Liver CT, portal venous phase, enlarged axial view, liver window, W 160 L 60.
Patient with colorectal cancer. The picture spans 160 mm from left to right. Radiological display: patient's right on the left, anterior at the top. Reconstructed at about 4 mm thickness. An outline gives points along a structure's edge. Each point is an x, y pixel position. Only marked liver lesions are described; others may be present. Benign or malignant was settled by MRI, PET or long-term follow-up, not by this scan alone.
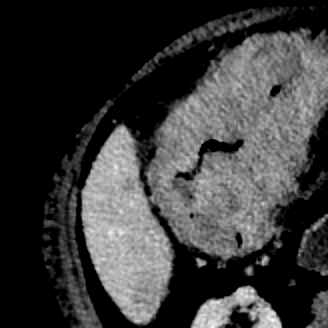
Two focal liver lesions are marked on this slice. (1) Mildly hypoattenuating lesion, 20 x 15 mm, in the right lobe, outline 138,272 155,272 161,278 161,293 153,307 136,307 130,299 132,282. (2) 8 x 6 mm hypoattenuating lesion in the right liver lobe, outline 126,178 133,180 133,191 129,193 122,189 122,182. Lesion 2 is too small to characterize on this CT alone. Lesion 1 measures about 75 HU relative to about 85 HU in the background liver. Both were classed as benign on MRI, PET or follow-up.